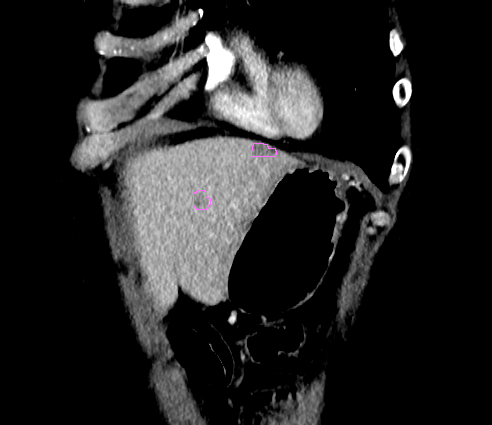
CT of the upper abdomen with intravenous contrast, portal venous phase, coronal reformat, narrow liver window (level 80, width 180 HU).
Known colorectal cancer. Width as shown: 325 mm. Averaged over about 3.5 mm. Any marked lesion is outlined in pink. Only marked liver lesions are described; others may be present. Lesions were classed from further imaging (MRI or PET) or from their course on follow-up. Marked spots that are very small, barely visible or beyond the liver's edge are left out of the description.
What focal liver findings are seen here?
A hypoattenuating lesion is seen in the left lobe, subcapsular; it measures about 16 x 8 mm on this plane.
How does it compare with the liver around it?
Its attenuation is about 75 HU; the background liver is about 100 HU.
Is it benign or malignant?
On further imaging or long-term follow-up, it proved malignant.